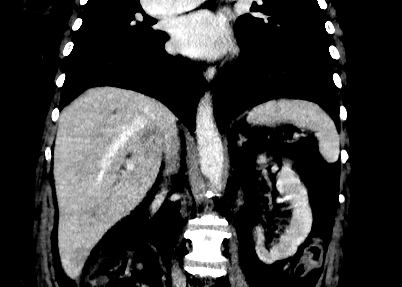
Portal venous CT of the liver, coronal reconstruction, liver window.
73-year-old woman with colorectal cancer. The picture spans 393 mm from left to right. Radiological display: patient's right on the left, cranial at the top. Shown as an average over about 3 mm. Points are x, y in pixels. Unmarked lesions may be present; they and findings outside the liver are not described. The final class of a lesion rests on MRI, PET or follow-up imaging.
- Findings: Two marked liver lesions are seen on this plane. (1) Mildly hypoattenuating lesion, 3.0 x 2.5 cm, in the liver, at (153, 137). (2) 2.0 x 1.5 cm oval mildly hypoattenuating lesion in the right lobe, subcapsular, about 70 HU, at (80, 253).
- Appearance: Lesion 1 measures about 70 HU relative to about 85 HU in the background liver.
- Impression: Two liver lesions, the larger 3.0 cm on this plane.
- Outcome: Both were classed as benign on MRI, PET or follow-up.